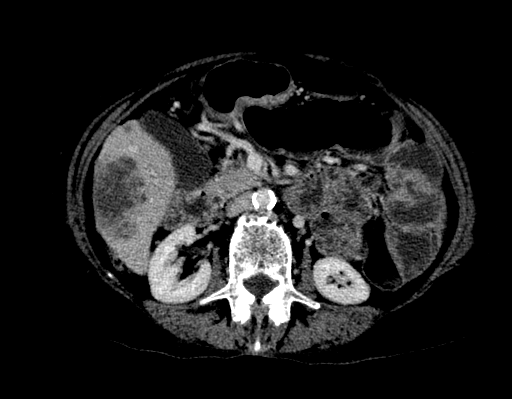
CT of the liver, portal venous phase, transverse slice, liver window.
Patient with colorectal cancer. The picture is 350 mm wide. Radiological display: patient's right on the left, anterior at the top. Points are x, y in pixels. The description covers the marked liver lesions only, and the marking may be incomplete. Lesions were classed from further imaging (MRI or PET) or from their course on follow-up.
{"findings": "This slice shows two marked liver lesions. (1) Heterogeneous lesion, 5.8 x 3.7 cm, in the right liver lobe, extending to the liver capsule, at (119, 198). (2) Hypoattenuating lesion, 0.7 cm, in the right liver lobe, at (128, 129). Lesion 2 is too small to characterize on this CT alone.", "appearance": "Lesion 1 measures mostly 25 to 65 HU, relative to about 95 HU in the background liver.", "impression": "Two liver lesions in the right lobe, the larger 5.8 cm on this slice.", "outcome": "Both were classed as malignant on MRI, PET or follow-up."}